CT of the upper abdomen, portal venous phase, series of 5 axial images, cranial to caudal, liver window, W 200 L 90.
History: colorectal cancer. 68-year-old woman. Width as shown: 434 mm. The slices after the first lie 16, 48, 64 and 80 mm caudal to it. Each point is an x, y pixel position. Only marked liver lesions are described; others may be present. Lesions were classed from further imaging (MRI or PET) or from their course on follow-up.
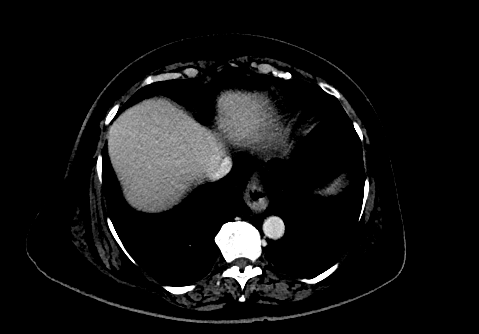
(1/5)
No liver lesion is outlined on this slice. Liver attenuation is about 100 HU.
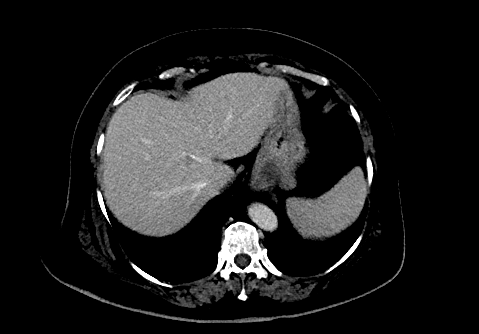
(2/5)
No liver lesion was outlined on this slice. The liver measures about 105 HU.
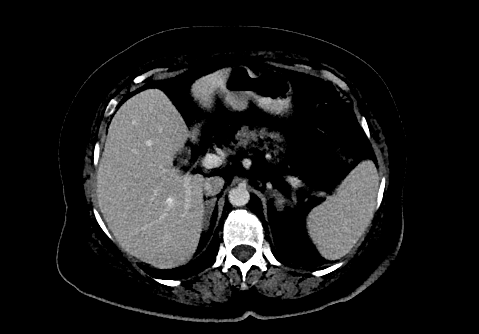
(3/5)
No focal lesion was marked in the liver shown. Liver attenuation is about 100 HU.
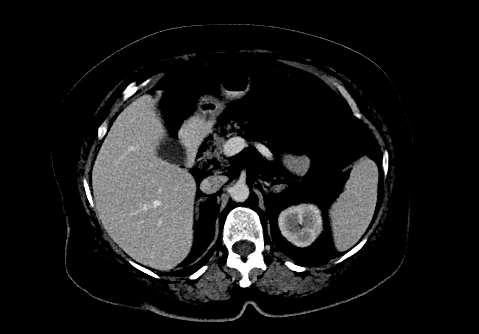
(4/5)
No focal liver lesion is marked on this slice. Liver attenuation is about 105 HU.
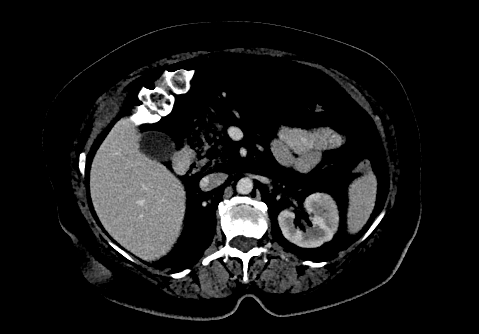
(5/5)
No focal liver lesion is marked on this slice. The liver measures about 100 HU.
IMPRESSION: No focal liver lesion is marked in this scan.